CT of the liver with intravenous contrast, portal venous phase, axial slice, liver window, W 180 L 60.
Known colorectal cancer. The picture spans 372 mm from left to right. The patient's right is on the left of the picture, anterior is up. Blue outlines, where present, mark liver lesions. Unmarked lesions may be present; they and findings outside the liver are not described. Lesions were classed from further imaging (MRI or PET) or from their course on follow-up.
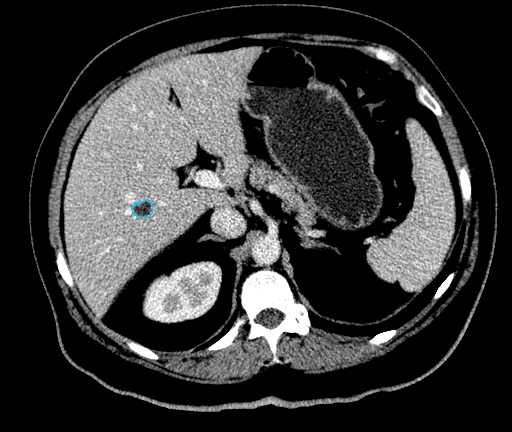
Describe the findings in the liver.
There is an ovoid markedly hypoattenuating focal lesion in the right hepatic lobe, measuring about 15 x 11 mm.
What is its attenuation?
It measures about 15 HU relative to about 90 HU in the background liver. Its margin is well defined.
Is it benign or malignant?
MRI, PET or follow-up imaging showed it to be benign.